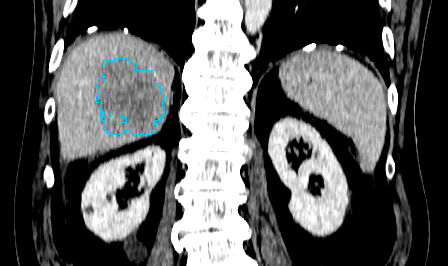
CT of the upper abdomen, portal venous phase, coronal reconstruction, liver window.
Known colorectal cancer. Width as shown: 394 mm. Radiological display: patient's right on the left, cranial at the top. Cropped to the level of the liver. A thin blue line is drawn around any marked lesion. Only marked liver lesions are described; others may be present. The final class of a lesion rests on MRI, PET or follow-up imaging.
FINDINGS: There is a hypoattenuating mass in the right liver lobe, measuring about 69 by 63 mm. It measures about 50 HU relative to about 70 HU in the background liver.
Summary: Hypoattenuating mass in the right liver lobe, up to 69 mm here.
Outcome: Malignant.